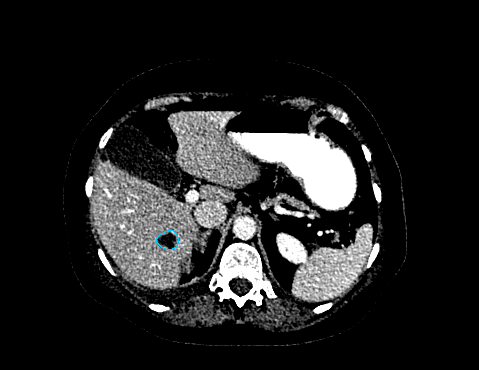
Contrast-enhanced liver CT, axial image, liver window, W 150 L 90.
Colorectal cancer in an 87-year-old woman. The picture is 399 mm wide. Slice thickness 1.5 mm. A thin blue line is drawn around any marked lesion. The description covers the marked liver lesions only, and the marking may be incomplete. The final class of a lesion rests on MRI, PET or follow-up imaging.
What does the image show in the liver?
A rounded markedly hypoattenuating lesion is seen in the right lobe, in its inferior part, posteriorly; it measures about 1.7 x 1.4 cm on this slice.
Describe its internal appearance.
Its attenuation is about 10 HU; the background liver is about 100 HU. Its margin is well defined.
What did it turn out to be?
It was classed as benign on MRI, PET or follow-up.